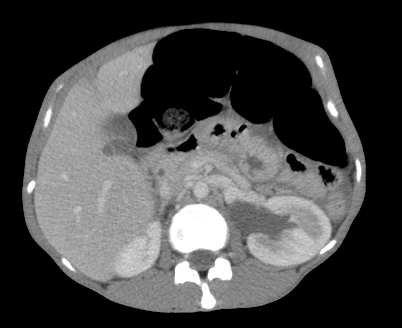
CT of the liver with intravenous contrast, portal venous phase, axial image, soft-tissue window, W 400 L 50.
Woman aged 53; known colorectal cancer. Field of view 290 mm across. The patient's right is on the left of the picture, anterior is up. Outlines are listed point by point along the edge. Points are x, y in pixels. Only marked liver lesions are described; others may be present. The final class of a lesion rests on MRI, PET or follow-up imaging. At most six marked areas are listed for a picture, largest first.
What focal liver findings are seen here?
No focal lesion was marked in the liver shown.